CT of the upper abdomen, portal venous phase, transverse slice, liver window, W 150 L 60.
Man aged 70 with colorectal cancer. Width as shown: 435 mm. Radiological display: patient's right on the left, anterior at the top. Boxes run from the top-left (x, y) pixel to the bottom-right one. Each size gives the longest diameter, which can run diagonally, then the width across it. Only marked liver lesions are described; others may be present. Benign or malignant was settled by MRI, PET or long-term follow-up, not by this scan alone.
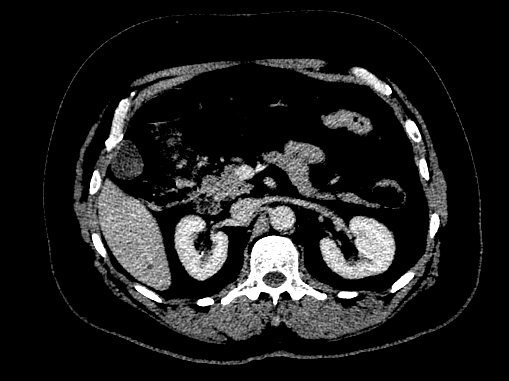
There is a hypoattenuating lesion in the right hepatic lobe, inferiorly, posteriorly, measuring about 6 x 4 mm. It is too small to characterize. Location on the image: (146, 264) to (151, 269). It was classed as benign on MRI, PET or follow-up.